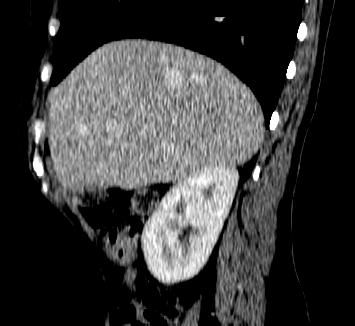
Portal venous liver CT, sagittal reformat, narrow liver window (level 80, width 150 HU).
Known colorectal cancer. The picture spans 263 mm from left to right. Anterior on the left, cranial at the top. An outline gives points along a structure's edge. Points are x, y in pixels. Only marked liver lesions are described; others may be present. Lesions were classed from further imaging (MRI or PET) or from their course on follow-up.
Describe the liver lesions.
No liver lesion is outlined on this plane. Liver attenuation is about 90 HU.